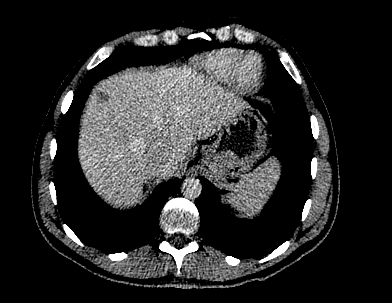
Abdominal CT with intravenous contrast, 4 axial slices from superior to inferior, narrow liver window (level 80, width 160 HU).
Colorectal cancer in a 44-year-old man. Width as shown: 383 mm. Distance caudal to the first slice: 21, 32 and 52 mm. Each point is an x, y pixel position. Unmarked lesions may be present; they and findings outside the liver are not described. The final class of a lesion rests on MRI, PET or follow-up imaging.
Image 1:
This slice shows a round hypoattenuating lesion of about 1.4 x 1.3 cm in the liver. It has about 30 HU lower attenuation than the background liver (60 versus 90 HU). It lies at (102, 96).
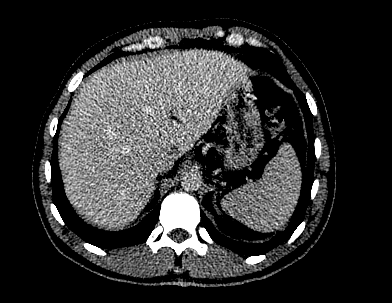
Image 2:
There is a hypoattenuating lesion in the liver, measuring about 1.6 x 1.4 cm. Its attenuation is about 55 HU; the background liver is about 85 HU.
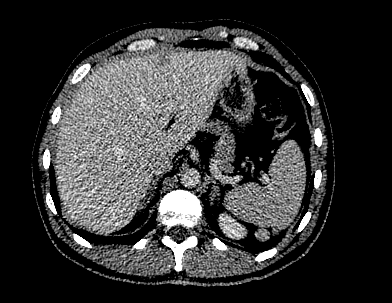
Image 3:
A mildly hypoattenuating lesion is seen in the left liver lobe; it measures about 1.4 x 1.2 cm on this slice. Its attenuation is about 75 HU; the background liver is about 90 HU. Location on the image: (163, 59).
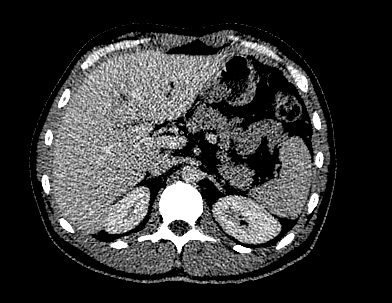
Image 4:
There is a rounded hypoattenuating focal lesion in the liver, measuring about 1.2 x 1.0 cm. It has about 35 HU lower attenuation than the background liver (55 versus 90 HU). Location on the image: (124, 96).
Conclusion: The scan shows four marked liver lesions. Over all slices, the largest by volume is 1.8 x 1.6 x 1.1 cm in extent (transverse x anteroposterior x craniocaudal), about 1.2 mL. Total marked lesion volume is about 4 mL.
Outcome: All of them were malignant.